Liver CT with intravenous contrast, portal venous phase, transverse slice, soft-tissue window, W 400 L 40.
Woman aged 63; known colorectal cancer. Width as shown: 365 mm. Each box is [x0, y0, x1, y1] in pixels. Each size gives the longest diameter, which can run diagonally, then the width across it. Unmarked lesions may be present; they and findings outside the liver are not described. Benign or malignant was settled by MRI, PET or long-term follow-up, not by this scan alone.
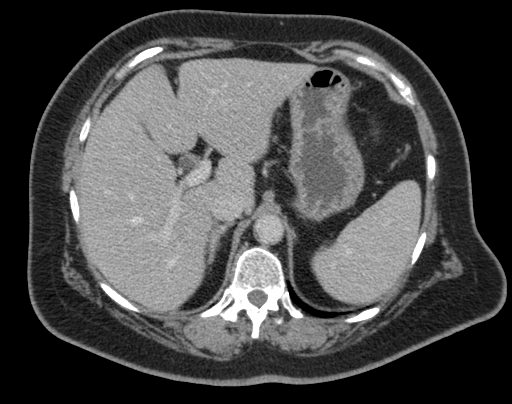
FINDINGS: No focal liver lesion is marked on this slice. The liver measures about 90 HU.